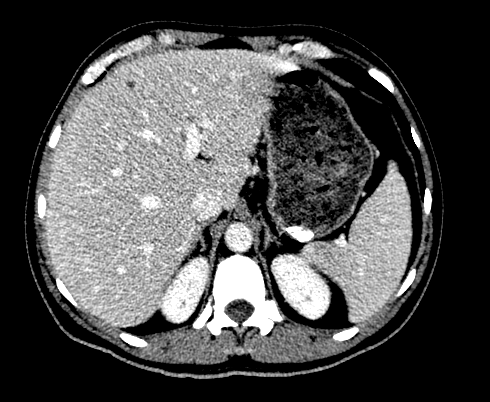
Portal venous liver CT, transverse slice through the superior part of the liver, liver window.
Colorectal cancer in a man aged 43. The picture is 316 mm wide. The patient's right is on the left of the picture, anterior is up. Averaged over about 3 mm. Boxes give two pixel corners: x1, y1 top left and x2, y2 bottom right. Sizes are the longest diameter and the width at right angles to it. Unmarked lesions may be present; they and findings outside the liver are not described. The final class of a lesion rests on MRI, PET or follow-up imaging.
Description: There is a hypoattenuating focal lesion in the liver, measuring about 0.6 cm. It is too small to characterize. Its bounding box is x1=126 y1=79 x2=134 y2=88.
Summary: Hypoattenuating focal lesion in the liver, up to 0.6 cm here.
Outcome: It was classed as benign on MRI, PET or follow-up.